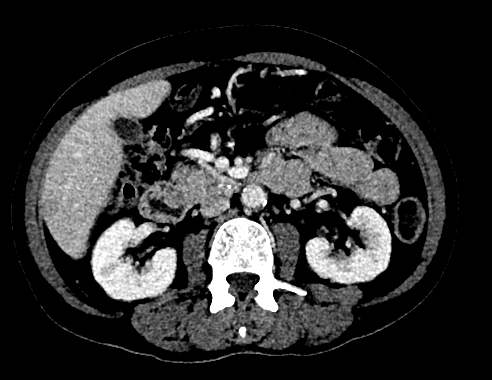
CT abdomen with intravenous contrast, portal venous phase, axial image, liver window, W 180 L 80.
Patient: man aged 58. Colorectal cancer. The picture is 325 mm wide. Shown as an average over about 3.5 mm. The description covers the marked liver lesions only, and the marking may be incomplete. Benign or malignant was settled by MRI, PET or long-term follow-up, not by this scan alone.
{"findings": "There is an ovoid mildly hypoattenuating focal lesion in the right liver lobe, measuring about 2.0 x 1.2 cm.", "appearance": "It has about 15 HU lower attenuation than the background liver (90 versus 105 HU).", "impression": "Ovoid mildly hypoattenuating focal lesion of 2.0 cm in the right liver lobe.", "outcome": "Malignant lesion."}